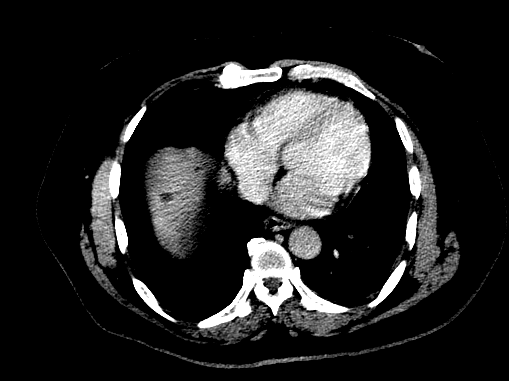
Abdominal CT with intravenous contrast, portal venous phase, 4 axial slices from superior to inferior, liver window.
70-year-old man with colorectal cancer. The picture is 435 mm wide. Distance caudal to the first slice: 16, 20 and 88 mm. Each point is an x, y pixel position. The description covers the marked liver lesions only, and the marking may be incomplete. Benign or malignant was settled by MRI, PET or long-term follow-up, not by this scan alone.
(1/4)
There is an oval hypoattenuating lesion in the right hepatic lobe, near the dome, measuring about 14 x 10 mm. It measures about 20 HU relative to about 65 HU in the adjacent liver. It lies at (167, 197).
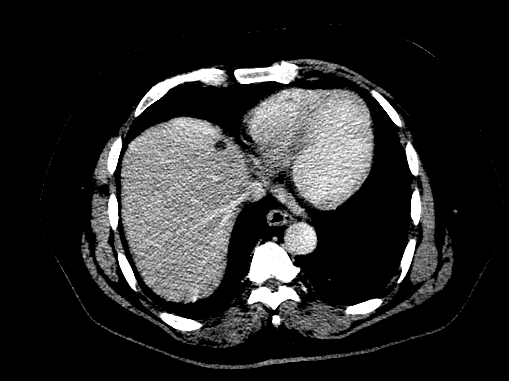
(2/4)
A rounded markedly hypoattenuating lesion is seen in the liver; it measures about 12 x 11 mm on this slice. Its attenuation is about 5 HU; the background liver is about 75 HU. Its margin is well defined. Position: (220, 145).
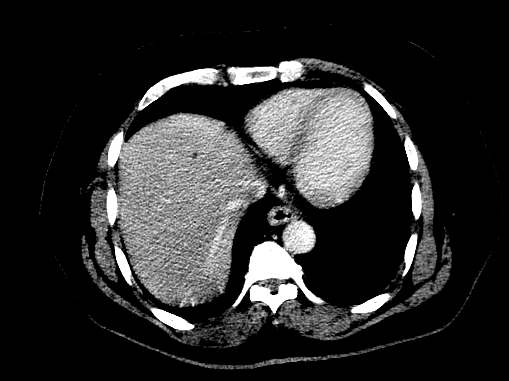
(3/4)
There is a hypoattenuating lesion in the liver, measuring about 7 mm. It is too small to characterize. Location on the image: (194, 155).
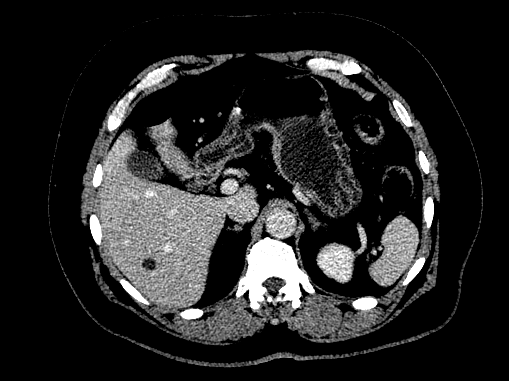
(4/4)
A markedly hypoattenuating lesion is seen in the right lobe, posteriorly; it measures about 15 x 12 mm on this slice. Its attenuation is about 5 HU; the background liver is about 70 HU. Its margin is well defined. Location on the image: (149, 264).
Impression: These slices show four marked liver lesions. The largest has a longest axial diameter of 15 mm over all slices and a craniocaudal extent of 14 mm; its volume is about 1.1 mL.
Outcome: All of them were classed as benign on MRI, PET or follow-up.